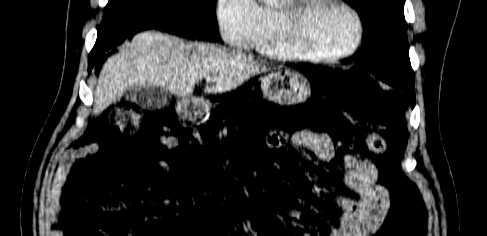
Liver CT, coronal reformatted image, liver window.
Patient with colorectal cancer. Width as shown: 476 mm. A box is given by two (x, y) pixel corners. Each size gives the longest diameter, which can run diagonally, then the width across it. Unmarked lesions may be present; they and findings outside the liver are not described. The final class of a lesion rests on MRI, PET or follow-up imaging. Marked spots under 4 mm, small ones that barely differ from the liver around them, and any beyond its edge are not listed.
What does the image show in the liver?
This plane shows at least two marked liver lesions.
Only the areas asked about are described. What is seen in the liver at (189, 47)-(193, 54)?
Hypoattenuating lesion in the liver, about 8 x 4 mm. It is too small to characterize on this CT alone. MRI, PET or follow-up imaging showed it to be benign.
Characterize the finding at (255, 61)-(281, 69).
Markedly hypoattenuating lesion in the left liver lobe, about 26 x 10 mm. Its attenuation is about 5 HU; the adjacent liver is about 60 HU. It proved to be benign.